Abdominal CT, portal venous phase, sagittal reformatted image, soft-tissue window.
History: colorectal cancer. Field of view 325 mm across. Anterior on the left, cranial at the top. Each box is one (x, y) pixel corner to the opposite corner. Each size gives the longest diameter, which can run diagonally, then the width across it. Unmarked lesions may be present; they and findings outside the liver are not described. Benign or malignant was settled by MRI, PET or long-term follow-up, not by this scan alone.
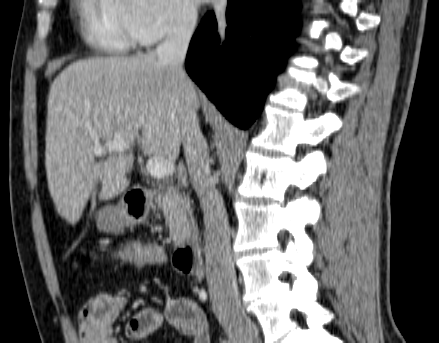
Description: No focal liver lesion is marked on this plane. The liver measures about 90 HU.